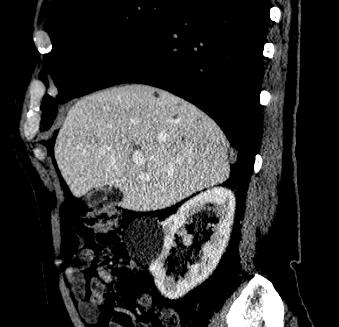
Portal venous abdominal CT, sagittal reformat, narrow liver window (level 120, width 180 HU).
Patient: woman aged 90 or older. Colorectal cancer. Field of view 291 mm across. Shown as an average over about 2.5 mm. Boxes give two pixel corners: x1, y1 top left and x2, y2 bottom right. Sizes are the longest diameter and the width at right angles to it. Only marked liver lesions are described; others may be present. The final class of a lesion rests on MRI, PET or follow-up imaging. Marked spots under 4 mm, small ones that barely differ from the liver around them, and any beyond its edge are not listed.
Findings: This plane shows at least three marked liver lesions. (1) 12 by 9 mm ovoid hypoattenuating lesion in the right hepatic lobe, within x1=113 y1=187 x2=123 y2=199. (2) Hypoattenuating lesion, 7 mm, in the right lobe, within x1=153 y1=91 x2=160 y2=97. (3) 7 by 4 mm hypoattenuating lesion in the right hepatic lobe, within x1=171 y1=114 x2=178 y2=118. Lesions 2 and 3 are under 1 cm, too small to characterize on CT. Lesion 1's attenuation is about 55 HU; the background liver is about 145 HU. It is well defined.
IMPRESSION: Multiple liver lesions in the right lobe, up to 12 mm here. All are hypoattenuating to the liver.
Result of further work-up: All of them proved benign.